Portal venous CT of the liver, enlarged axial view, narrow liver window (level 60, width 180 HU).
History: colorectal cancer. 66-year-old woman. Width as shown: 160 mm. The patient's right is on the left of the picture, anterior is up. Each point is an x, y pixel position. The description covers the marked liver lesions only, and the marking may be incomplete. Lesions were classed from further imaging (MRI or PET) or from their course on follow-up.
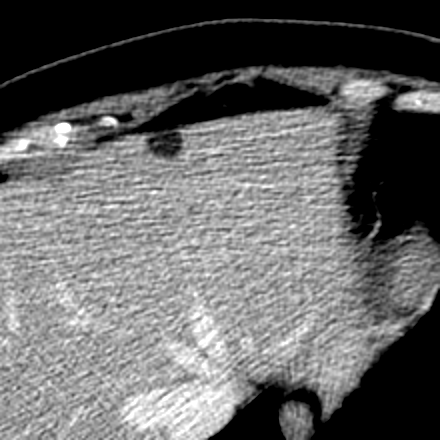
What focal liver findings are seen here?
Markedly hypoattenuating lesion in the left lobe, subcapsular, about 14 by 11 mm.
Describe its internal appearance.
It measures about -5 HU relative to about 80 HU in the background liver. It is well defined.
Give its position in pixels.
Position: (165, 142).
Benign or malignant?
It proved benign.